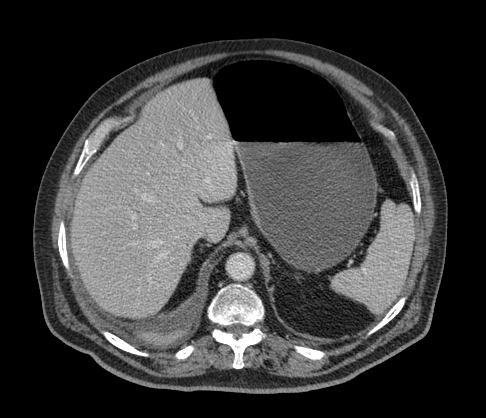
CT of the upper abdomen, portal venous phase, axial image, abdominal window (level 40, width 400 HU).
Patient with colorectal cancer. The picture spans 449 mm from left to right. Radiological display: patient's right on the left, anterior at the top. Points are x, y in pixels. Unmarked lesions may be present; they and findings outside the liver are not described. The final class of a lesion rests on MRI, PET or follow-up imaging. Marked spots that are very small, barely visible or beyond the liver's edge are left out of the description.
No liver lesion was outlined on this slice. Liver attenuation is about 85 HU.